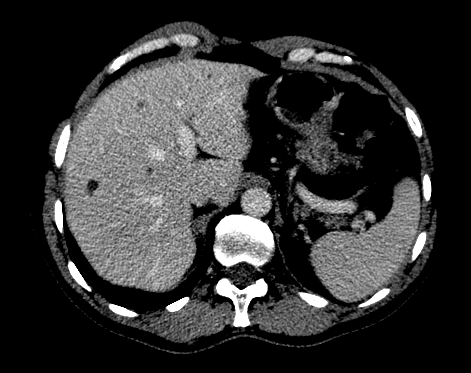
Portal venous liver CT, three planes through one lesion, liver window.
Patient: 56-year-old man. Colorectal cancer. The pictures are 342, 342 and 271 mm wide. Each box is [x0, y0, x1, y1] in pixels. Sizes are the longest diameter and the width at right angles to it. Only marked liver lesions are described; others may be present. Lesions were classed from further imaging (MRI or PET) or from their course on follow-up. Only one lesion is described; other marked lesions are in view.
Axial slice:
There is a hypoattenuating focal lesion in the right hepatic lobe, measuring about 1.3 x 0.9 cm. It measures about 20 HU relative to about 95 HU in the background liver. It is well circumscribed. Position: [86, 179, 98, 195].
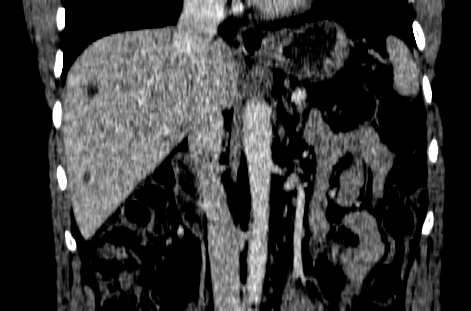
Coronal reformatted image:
1.4 x 0.9 cm. Position: [87, 80, 98, 98].
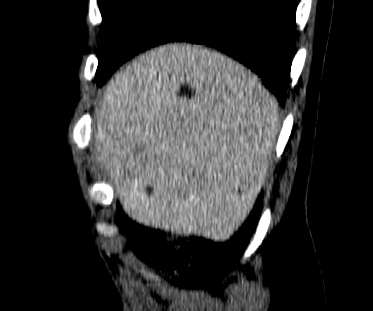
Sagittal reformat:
1.4 x 1.2 cm. Location on the image: [179, 80, 195, 98].
IMPRESSION: Over all slices, the lesion is 0.9 x 1.2 x 1.4 cm in extent (transverse x anteroposterior x craniocaudal), about 0.77 mL.
Outcome: It proved benign.